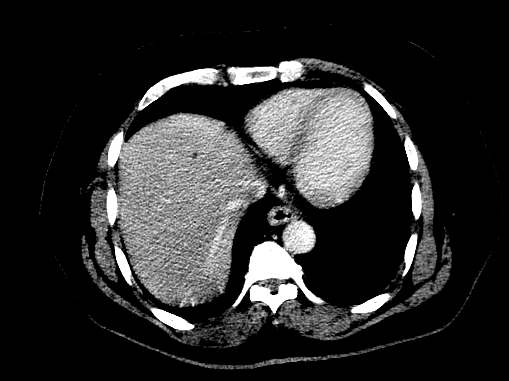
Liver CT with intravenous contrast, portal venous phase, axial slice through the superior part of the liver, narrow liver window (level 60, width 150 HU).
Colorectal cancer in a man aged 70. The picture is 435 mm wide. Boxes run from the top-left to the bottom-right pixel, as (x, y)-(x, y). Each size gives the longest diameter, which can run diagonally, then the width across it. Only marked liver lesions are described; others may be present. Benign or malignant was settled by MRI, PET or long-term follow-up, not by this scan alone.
Findings: This slice shows a hypoattenuating lesion of about 7 mm in the liver. It is too small to characterize. Location on the image: (192, 152)-(199, 158).
IMPRESSION: Hypoattenuating lesion of 7 mm in the liver.
Outcome: On further imaging or long-term follow-up, it proved benign.